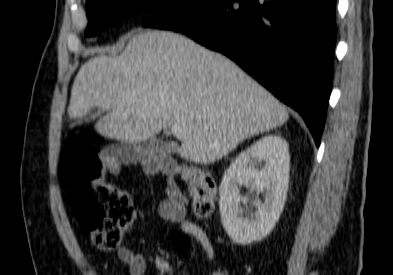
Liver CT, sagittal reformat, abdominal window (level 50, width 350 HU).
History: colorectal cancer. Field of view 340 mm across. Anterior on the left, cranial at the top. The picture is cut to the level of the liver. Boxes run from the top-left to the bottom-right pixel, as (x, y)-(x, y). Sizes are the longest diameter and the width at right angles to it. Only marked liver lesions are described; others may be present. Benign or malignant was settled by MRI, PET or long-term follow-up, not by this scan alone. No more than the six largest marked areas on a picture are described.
Description: No liver lesion was outlined on this plane.